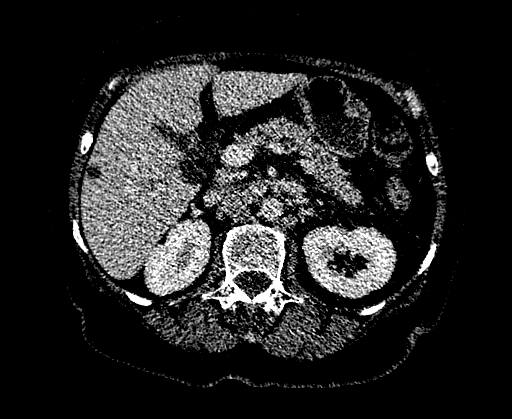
Portal venous abdominal CT, axial, coronal and sagittal views through a lesion, liver window.
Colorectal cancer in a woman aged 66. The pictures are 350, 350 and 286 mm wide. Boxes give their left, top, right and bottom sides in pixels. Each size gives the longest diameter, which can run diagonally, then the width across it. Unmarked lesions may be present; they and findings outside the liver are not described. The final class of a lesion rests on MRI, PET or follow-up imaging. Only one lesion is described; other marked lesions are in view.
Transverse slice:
Markedly hypoattenuating lesion in the liver, subcapsular, about 16 x 13 mm. It measures about 10 HU relative to about 90 HU in the background liver. Its bounding box is left=183, top=164, right=205, bottom=183.
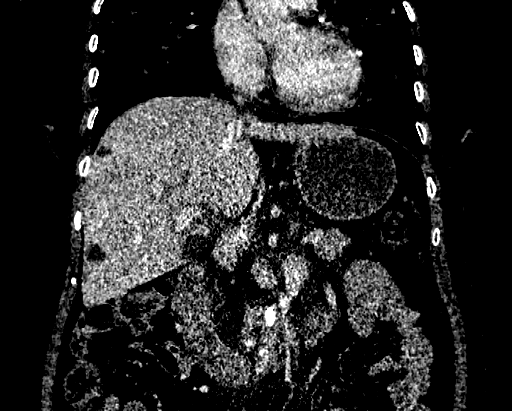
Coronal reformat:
20 x 12 mm. Location on the image: left=181, top=236, right=205, bottom=258.
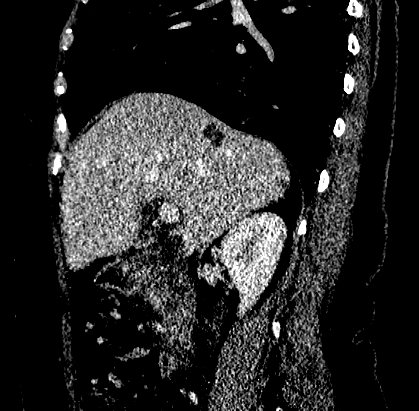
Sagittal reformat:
16 x 14 mm. Its bounding box is left=165, top=236, right=183, bottom=258.
Conclusion: Over all its slices, the lesion spans 18 mm transverse, 16 mm anteroposterior and 16 mm craniocaudal, volume about 1.8 mL.
Outcome: On further imaging or long-term follow-up, it proved benign.